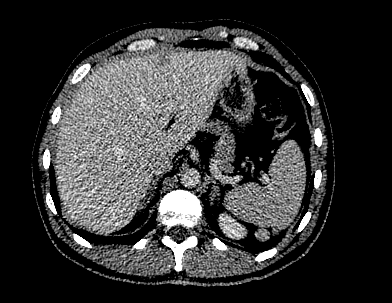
Abdominal CT with intravenous contrast, axial, coronal and sagittal views through a lesion, liver window.
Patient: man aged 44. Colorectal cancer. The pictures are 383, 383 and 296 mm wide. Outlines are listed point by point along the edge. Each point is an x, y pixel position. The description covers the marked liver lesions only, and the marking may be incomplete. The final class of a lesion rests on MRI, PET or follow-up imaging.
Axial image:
A rounded mildly hypoattenuating lesion is seen in the left hepatic lobe; it measures about 14 by 12 mm on this slice. Its attenuation is about 75 HU; the background liver is about 90 HU. Its outline runs through 160,54 166,54 169,56 170,60 166,65 157,64 157,57.
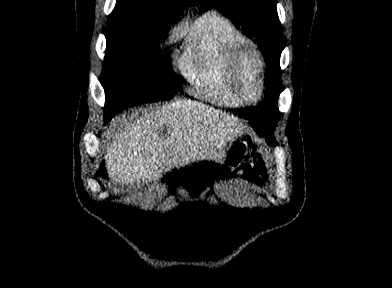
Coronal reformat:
12 by 12 mm. Its edge follows 160,126 167,126 168,134 166,136 158,136 157,127.
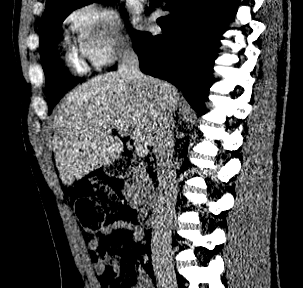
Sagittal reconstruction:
14 by 10 mm. Outline: 56,126 64,126 64,128 62,130 62,136 54,136 54,128.
Summary: The lesion has a longest axial diameter of 14 mm over all slices and a craniocaudal extent of 11 mm; its volume is about 0.96 mL.
Outcome: It proved malignant.